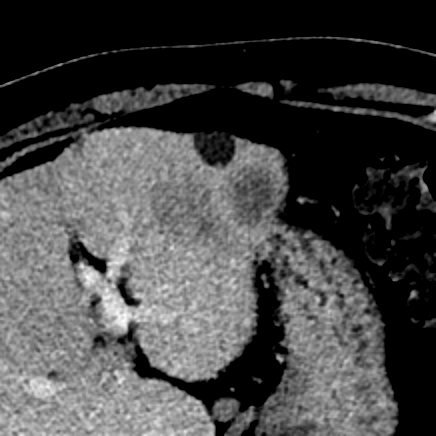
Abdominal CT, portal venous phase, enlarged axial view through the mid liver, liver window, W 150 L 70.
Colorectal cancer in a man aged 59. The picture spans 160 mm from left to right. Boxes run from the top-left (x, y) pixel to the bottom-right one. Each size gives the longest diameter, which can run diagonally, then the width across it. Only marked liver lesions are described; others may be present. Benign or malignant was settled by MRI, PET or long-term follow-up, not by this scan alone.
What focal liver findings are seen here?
Two marked liver lesions are seen on this slice.
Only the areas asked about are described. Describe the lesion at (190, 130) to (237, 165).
Markedly hypoattenuating lesion in the left liver lobe, subcapsular, about 17 by 13 mm. Its attenuation is about 10 HU; the background liver is about 75 HU. It is well defined. It proved benign.
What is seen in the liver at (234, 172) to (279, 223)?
Hypoattenuating focal lesion in the left lobe, about 19 by 15 mm. Its attenuation is about 45 HU; the background liver is about 75 HU. It proved malignant.